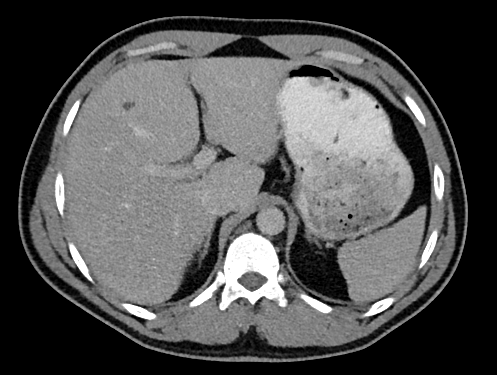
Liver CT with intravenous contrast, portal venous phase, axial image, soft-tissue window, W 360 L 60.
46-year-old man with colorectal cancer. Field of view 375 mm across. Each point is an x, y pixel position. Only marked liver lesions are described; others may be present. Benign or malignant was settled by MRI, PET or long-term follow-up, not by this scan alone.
An elongated hypoattenuating lesion is seen in the right liver lobe; it measures about 11 by 5 mm on this slice. Position: (126, 105). It proved benign.